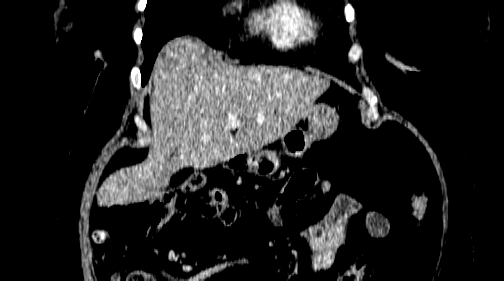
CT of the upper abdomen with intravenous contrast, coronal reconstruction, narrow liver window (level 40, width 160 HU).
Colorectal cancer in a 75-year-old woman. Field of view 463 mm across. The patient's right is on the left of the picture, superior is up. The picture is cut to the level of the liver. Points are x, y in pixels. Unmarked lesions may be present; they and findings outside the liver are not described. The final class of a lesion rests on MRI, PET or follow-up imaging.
- Findings: Elongated hypoattenuating lesion in the liver, about 11 by 4 mm.
- Position: (170, 154).
- Impression: Elongated hypoattenuating lesion of 11 mm in the liver.
- Outcome: It was classed as benign on MRI, PET or follow-up.